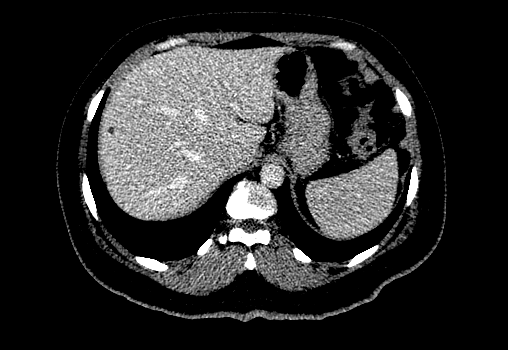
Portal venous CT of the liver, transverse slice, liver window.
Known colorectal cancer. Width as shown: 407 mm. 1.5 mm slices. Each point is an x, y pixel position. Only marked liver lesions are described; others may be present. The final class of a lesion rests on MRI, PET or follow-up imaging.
Findings: A hypoattenuating lesion is seen in the right hepatic lobe; it measures about 7 mm on this slice. It is too small to characterize. Position: (111, 130).
Summary: Hypoattenuating lesion of 7 mm in the right hepatic lobe.
Outcome: MRI, PET or follow-up imaging showed it to be benign.